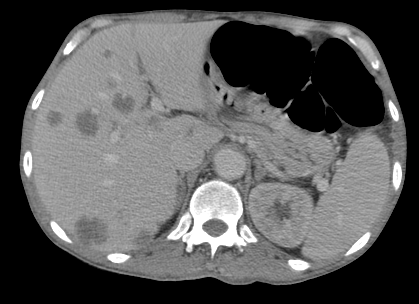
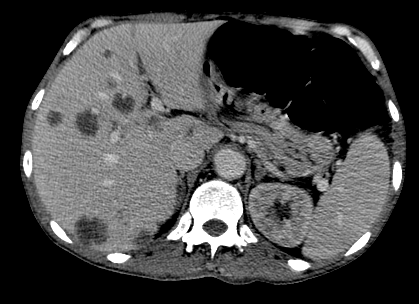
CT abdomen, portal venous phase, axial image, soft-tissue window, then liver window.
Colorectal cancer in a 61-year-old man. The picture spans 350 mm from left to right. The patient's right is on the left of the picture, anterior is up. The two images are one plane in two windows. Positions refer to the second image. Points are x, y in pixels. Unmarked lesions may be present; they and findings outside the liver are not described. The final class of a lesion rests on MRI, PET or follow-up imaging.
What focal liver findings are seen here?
Nine focal liver lesions are marked on this slice.
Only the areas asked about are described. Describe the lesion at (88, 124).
Round hypoattenuating lesion in the right liver lobe, about 22 by 20 mm. It has about 55 HU lower attenuation than the background liver (35 versus 90 HU). It proved malignant.
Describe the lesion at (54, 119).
Round hypoattenuating focal lesion in the right lobe, about 14 by 13 mm. It measures about 45 HU relative to about 95 HU in the background liver. It proved malignant.
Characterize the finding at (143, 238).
Hypoattenuating lesion in the right liver lobe, about 15 by 12 mm. This slice passes through the inferior margin of the lesion. It has about 50 HU lower attenuation than the background liver (35 versus 85 HU). It was classed as malignant.